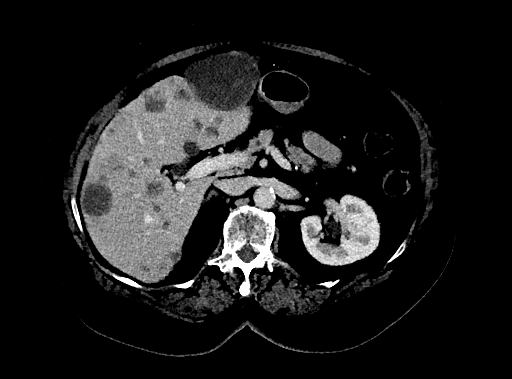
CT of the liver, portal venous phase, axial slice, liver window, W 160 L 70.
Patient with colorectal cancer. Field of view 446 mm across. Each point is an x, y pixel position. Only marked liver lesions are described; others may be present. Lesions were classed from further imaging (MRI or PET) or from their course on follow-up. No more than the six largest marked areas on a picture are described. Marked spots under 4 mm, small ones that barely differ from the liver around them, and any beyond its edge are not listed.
{"findings": "Numerous liver lesions are marked on this slice. (1) 6.8 x 5.3 cm markedly hypoattenuating lesion mostly in the left hepatic lobe, extending to the liver capsule, at (229, 79). (2) 3.9 x 2.9 cm oval hypoattenuating lesion in the right liver lobe, about 30 HU, at (97, 199). (3) 2.1 x 1.7 cm hypoattenuating lesion in the liver, about 45 HU, at (153, 103). (4) 1.5 x 1.3 cm rounded hypoattenuating lesion in the right hepatic lobe, about 50 HU, at (154, 189). (5) Oval hypoattenuating focal lesion, 1.5 x 1.1 cm, about 45 HU, in the liver, at (182, 94). (6) Rounded markedly hypoattenuating focal lesion, 1.3 x 1.2 cm, about 15 HU, in the liver, subcapsular, with the slice passing through its inferior margin, at (190, 147).", "appearance": "Lesion 1 has about 65 HU lower attenuation than the background liver (15 versus 80 HU).", "impression": "Multiple liver lesions, up to 6.8 cm here. All are hypoattenuating to the liver.", "outcome": "Lesions 1, 2, 3, 4 and 5 were malignant; lesion 6 was benign."}